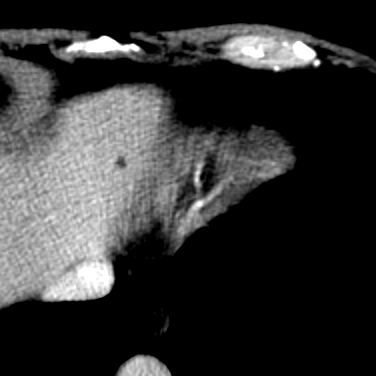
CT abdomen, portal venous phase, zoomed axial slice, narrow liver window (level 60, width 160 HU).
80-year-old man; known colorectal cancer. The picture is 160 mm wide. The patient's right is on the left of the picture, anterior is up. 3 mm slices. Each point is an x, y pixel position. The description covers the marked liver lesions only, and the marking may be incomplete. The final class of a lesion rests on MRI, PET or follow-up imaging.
Hypoattenuating lesion in the left hepatic lobe, about 0.8 x 0.6 cm. It is under 1 cm, too small to characterize on CT. It lies at (120, 163). MRI, PET or follow-up imaging showed it to be benign.